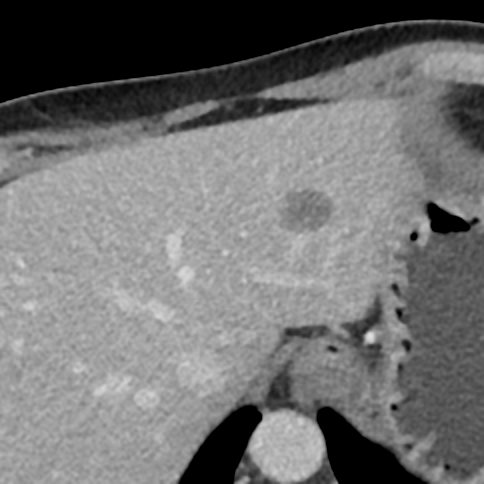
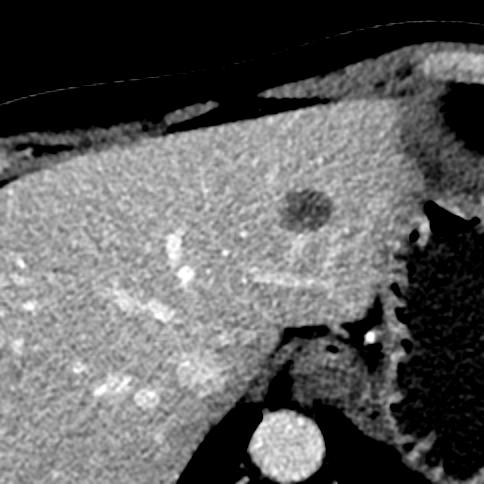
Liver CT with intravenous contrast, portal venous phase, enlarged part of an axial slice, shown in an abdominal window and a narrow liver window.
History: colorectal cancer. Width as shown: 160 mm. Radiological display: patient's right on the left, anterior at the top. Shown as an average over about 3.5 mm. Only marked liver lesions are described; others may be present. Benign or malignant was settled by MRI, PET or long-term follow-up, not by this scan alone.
- Findings: A hypoattenuating lesion is seen in the left lobe; it measures about 2.2 x 1.6 cm on this slice.
- Appearance: It has about 55 HU lower attenuation than the background liver (50 versus 105 HU).
- Impression: Hypoattenuating lesion in the left lobe, up to 2.2 cm here.
- Outcome: Malignant.